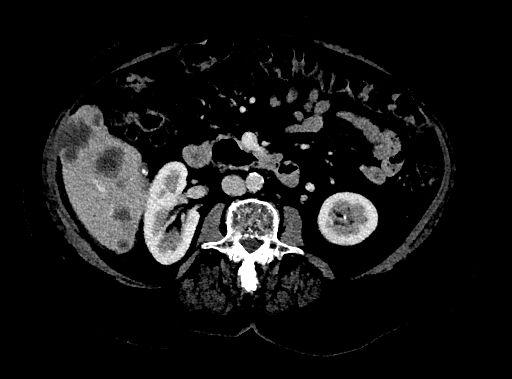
Portal venous CT of the liver, three planes through one lesion, liver window.
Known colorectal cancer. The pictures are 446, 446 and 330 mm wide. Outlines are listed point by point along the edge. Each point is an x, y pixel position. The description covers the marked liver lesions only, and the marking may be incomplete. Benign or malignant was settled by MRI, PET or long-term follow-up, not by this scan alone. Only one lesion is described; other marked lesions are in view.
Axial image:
Heterogeneous lesion in the right hepatic lobe, about 29 by 27 mm. Most of it measures between 20 and 45 HU, relative to about 75 HU in the background liver. Its outline runs through 110,147 116,147 121,149 121,153 123,157 123,166 118,174 118,177 116,178 105,177 101,174 96,173 95,163 97,156.
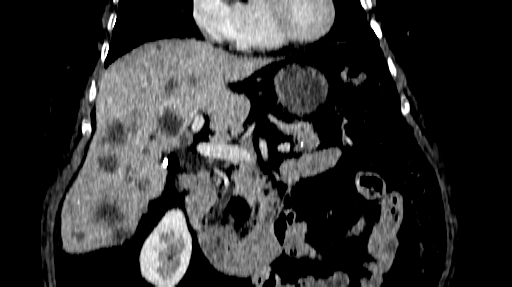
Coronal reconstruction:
42 by 27 mm. Its edge follows 105,197 108,197 109,200 116,200 119,204 121,204 124,214 121,224 128,225 130,227 130,231 128,231 118,242 113,238 112,227 108,226 107,224 102,224 96,219 96,204 101,200 104,200.
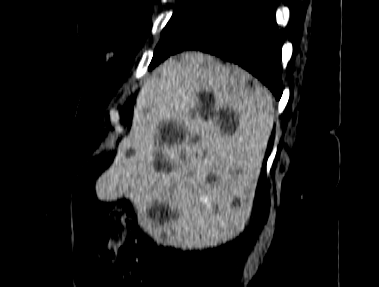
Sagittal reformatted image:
39 by 26 mm. Outline: 153,200 166,200 174,209 178,211 178,217 172,223 172,226 177,232 175,238 172,238 169,233 166,234 166,238 161,238 162,227 155,226 151,218 148,217 147,207.
Conclusion: The lesion has a longest axial diameter of 31 mm over all slices and a craniocaudal extent of 40 mm; its volume is about 12 mL.
Outcome: Malignant lesion.